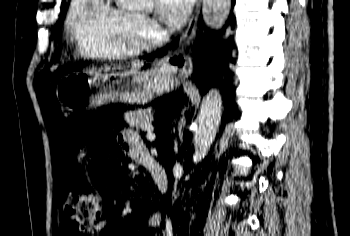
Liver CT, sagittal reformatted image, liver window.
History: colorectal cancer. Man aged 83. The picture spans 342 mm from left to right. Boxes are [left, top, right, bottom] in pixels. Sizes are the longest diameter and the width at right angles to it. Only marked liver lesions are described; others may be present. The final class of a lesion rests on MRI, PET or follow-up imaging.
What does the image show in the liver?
This plane shows a markedly hypoattenuating focal lesion of about 3.7 x 0.9 cm in the left hepatic lobe. This is a plane through the left margin of the lesion.
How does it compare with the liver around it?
Its attenuation is about 10 HU; the adjacent liver is about 55 HU.
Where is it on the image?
It lies within [95, 63, 132, 69].
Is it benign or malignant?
Benign lesion.